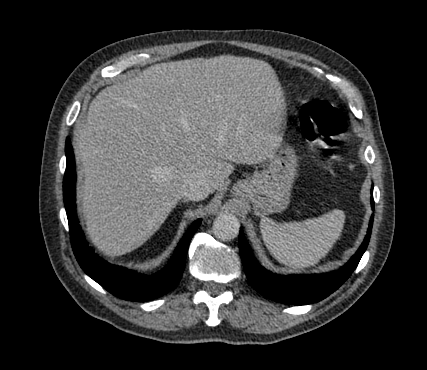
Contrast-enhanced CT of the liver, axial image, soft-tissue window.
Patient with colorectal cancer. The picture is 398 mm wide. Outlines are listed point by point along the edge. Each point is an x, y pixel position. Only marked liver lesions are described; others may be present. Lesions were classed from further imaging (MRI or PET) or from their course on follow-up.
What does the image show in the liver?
No focal liver lesion is marked on this slice.